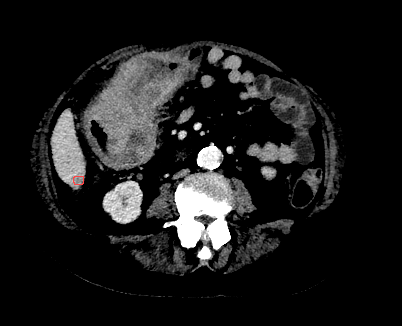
Portal venous CT of the liver, transverse slice, liver window, W 160 L 60.
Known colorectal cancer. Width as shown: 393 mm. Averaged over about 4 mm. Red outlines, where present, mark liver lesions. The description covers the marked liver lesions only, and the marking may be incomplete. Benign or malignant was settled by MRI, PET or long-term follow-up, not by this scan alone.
FINDINGS: A hypoattenuating lesion is seen in the right hepatic lobe; it measures about 7 x 5 mm on this slice. This is a slice through the inferior margin of the lesion.
Conclusion: Hypoattenuating lesion in the right hepatic lobe, 7 mm on this slice.
Outcome: MRI, PET or follow-up imaging showed it to be benign.